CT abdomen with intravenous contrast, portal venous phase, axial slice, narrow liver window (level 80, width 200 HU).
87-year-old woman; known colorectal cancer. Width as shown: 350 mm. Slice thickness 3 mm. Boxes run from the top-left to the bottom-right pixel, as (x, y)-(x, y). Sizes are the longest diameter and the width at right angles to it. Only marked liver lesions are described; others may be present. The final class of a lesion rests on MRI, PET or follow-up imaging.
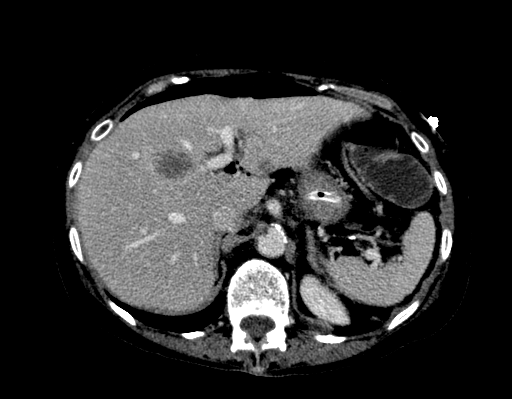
Findings: This slice shows two marked liver lesions. (1) 24 x 18 mm hypoattenuating lesion in the liver, within (158, 152)-(192, 178). (2) Hypoattenuating focal lesion, 6 mm, in the left lobe, with the slice passing through its inferior margin, within (261, 162)-(268, 169). Lesion 1 measures about 55 HU relative to about 95 HU in the background liver.
Summary: Two liver lesions, the larger 24 mm on this slice.
Outcome: Both were malignant.